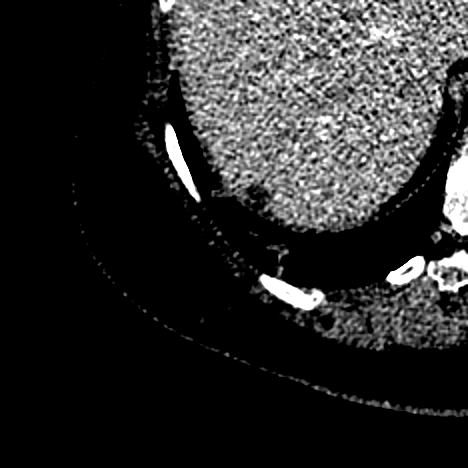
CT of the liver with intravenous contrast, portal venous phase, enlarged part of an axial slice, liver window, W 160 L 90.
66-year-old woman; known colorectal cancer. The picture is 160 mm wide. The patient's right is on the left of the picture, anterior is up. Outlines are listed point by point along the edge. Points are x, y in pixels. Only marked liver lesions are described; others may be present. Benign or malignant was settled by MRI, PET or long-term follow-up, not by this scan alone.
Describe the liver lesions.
This slice shows a hypoattenuating lesion of about 10 x 8 mm in the right lobe, posteriorly, subcapsular.
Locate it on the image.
Its outline runs through (252, 182) (263, 184) (269, 194) (269, 199) (261, 209) (256, 209) (246, 199) (246, 188).
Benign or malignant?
MRI, PET or follow-up imaging showed it to be benign.